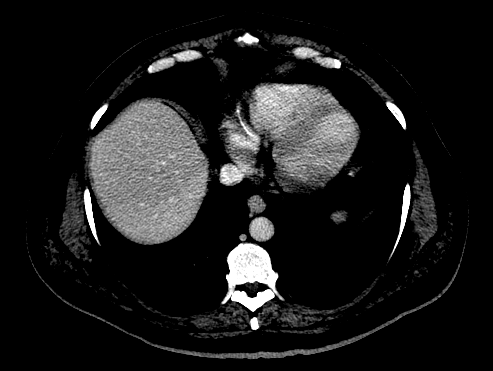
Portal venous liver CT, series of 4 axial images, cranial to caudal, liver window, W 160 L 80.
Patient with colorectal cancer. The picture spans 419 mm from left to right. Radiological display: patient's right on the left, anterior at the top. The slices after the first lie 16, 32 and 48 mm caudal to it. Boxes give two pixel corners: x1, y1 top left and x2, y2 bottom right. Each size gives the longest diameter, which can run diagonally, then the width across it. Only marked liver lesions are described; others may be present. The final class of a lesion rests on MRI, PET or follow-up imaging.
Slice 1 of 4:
No focal lesion was marked in the liver shown. Liver attenuation is about 90 HU.
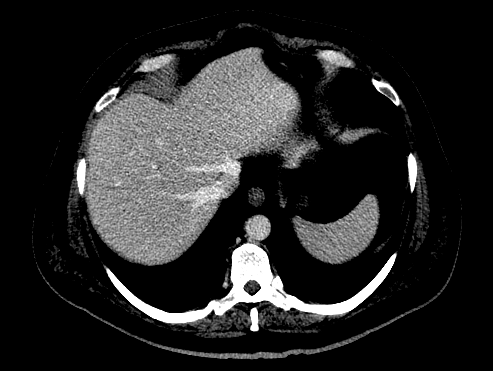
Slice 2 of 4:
No focal liver lesion is marked on this slice. Liver attenuation is about 90 HU.
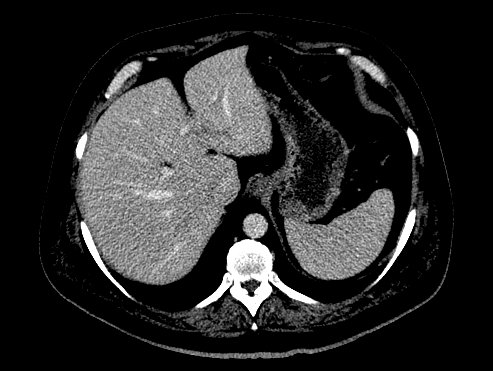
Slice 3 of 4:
No focal liver lesion is marked on this slice. The liver measures about 90 HU.
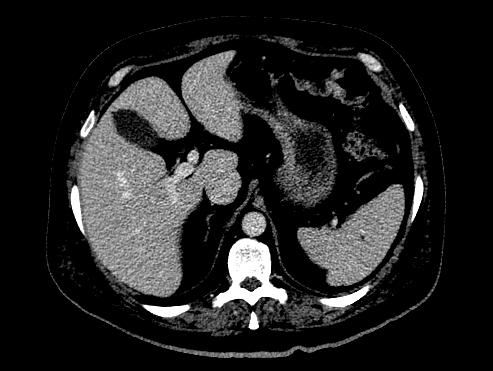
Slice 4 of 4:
No liver lesion was outlined on this slice. Liver attenuation is about 90 HU.
Summary: No focal liver lesion, benign or malignant, was marked in this scan.